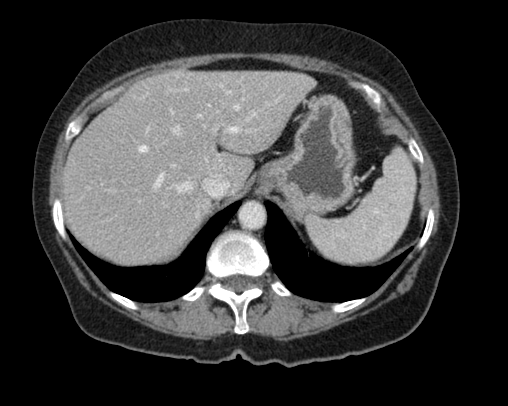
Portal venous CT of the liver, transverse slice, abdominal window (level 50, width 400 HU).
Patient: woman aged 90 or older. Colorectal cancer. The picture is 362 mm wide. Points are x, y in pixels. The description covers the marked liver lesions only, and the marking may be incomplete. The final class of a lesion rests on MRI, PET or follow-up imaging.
Description: No focal lesion was marked in the liver shown. Liver attenuation is about 105 HU.